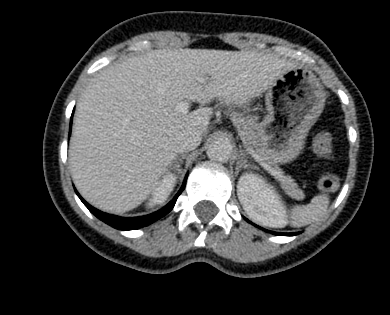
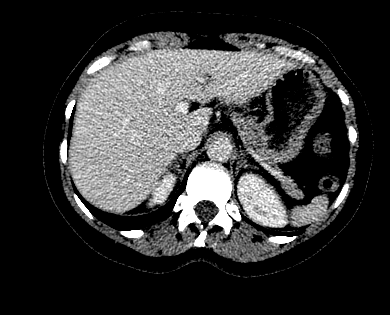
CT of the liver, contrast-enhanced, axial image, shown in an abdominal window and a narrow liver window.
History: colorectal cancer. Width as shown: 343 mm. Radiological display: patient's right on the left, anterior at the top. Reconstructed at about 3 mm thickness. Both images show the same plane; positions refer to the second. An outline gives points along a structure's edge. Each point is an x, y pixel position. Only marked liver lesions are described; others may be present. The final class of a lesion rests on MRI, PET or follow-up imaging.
No liver lesion was outlined on this slice.